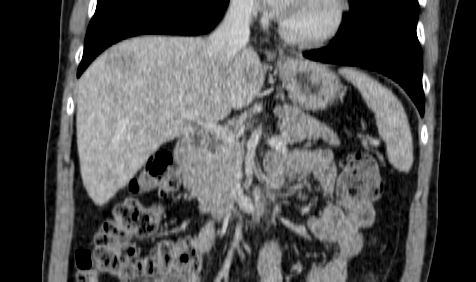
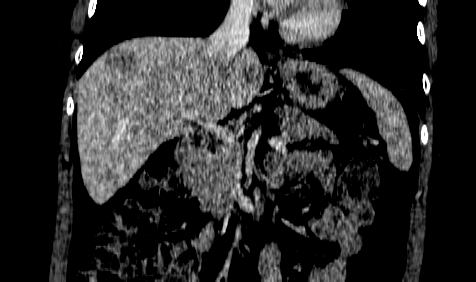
CT of the upper abdomen, portal venous phase, coronal reformatted image, shown in an abdominal window and a narrow liver window.
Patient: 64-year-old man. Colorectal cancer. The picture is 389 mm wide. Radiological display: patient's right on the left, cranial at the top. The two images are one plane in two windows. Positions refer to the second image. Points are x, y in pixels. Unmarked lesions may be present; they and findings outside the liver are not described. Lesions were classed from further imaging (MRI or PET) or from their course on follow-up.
{"findings": "This plane shows two marked liver lesions. (1) Ovoid hypoattenuating lesion, 26 x 19 mm, in the right liver lobe, at (124, 59). (2) 15 x 14 mm hypoattenuating lesion in the left lobe, with the plane passing through its posterior margin, at (252, 75).", "appearance": "Lesion 1's attenuation is about 80 HU; the background liver is about 105 HU.", "impression": "Two liver lesions, one in each lobe, the larger 26 mm on this plane.", "outcome": "Both were classed as benign on MRI, PET or follow-up."}